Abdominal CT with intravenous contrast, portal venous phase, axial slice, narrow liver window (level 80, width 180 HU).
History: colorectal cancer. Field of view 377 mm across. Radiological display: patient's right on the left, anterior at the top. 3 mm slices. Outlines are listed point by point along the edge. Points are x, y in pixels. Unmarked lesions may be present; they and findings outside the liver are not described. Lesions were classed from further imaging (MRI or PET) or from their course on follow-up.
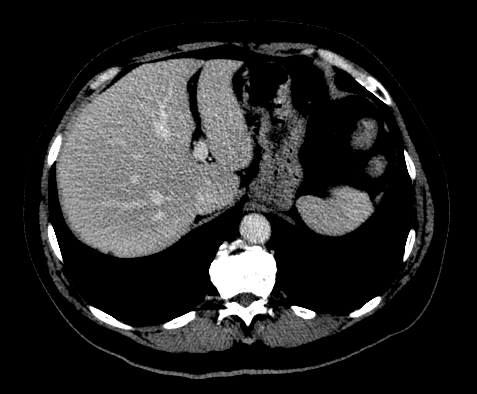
Findings: Hypoattenuating lesion in the right hepatic lobe, posteriorly, subcapsular, about 6 mm. It is too small to characterize on this CT alone. Outline: 111,249 113,252 113,256 107,254 107,252.
Summary: Hypoattenuating lesion in the right hepatic lobe, up to 6 mm here.
Outcome: On further imaging or long-term follow-up, it proved benign.